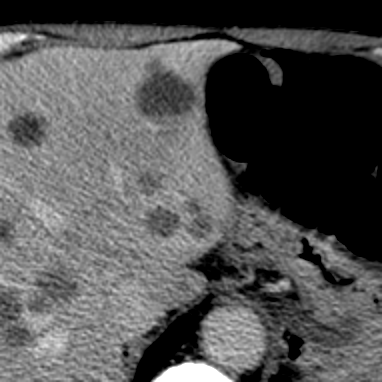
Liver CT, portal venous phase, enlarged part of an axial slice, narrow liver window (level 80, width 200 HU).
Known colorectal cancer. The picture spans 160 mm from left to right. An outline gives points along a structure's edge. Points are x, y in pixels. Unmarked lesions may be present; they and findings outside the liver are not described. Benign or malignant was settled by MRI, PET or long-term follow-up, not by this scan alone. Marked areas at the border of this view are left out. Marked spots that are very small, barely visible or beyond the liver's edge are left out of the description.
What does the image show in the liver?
At least six marked liver lesions are seen on this slice. (1) 27 x 24 mm hypoattenuating focal lesion in the left liver lobe, outline 156,60 162,68 173,72 195,88 197,103 191,113 160,123 144,115 138,107 136,92 148,77 148,66. (2) 21 x 13 mm hypoattenuating lesion in the liver, outline 50,272 61,272 75,284 75,291 67,301 56,301 43,311 34,311 32,302 40,293 38,284 45,280. (3) Rounded hypoattenuating focal lesion, 15 x 13 mm, in the liver, outline 22,116 35,116 45,122 45,135 37,145 24,147 14,139 12,124. (4) 14 x 12 mm rounded hypoattenuating lesion in the left liver lobe, outline 156,208 163,208 177,214 179,227 173,235 156,237 148,229 146,223 148,216. (5) Hypoattenuating lesion, 18 x 9 mm, in the liver, outline 192,200 201,204 201,213 213,224 213,233 205,239 196,239 190,233 190,224 194,221 194,216 188,211 188,204. (6) Hypoattenuating focal lesion, 8 mm, in the left liver lobe, outline 148,174 159,178 159,187 153,193 148,193 140,183 140,178. Lesion 6 is under 1 cm, too small to characterize on CT.
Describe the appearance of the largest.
Lesion 1 measures about 35 HU relative to about 85 HU in the background liver.
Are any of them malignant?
All of them were malignant.